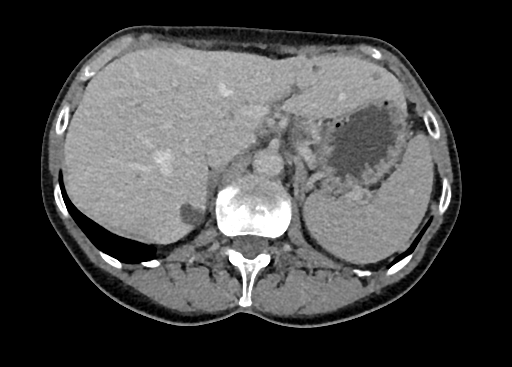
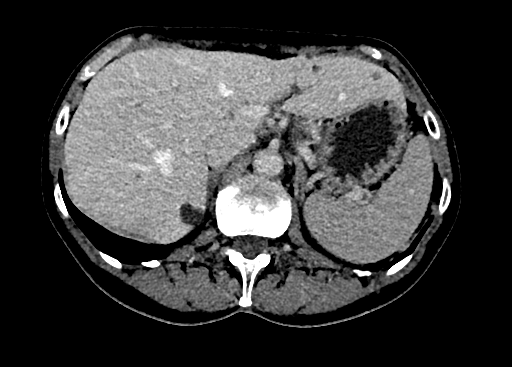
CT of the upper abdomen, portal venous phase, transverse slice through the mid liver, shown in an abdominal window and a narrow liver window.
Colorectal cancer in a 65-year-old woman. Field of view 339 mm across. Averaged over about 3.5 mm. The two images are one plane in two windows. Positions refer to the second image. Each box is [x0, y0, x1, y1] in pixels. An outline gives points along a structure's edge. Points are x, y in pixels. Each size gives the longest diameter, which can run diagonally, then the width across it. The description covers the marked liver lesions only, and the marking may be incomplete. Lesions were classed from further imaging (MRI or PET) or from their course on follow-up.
{"findings": "This slice shows three marked liver lesions. (1) Markedly hypoattenuating lesion, 16 by 13 mm, in the liver, subcapsular, outline 186,204 190,204 194,208 201,211 201,220 196,225 189,225 184,222 183,217 181,216 181,207. (2) Hypoattenuating lesion, 8 mm, in the left lobe, outline 376,71 381,73 381,78 377,81 372,80 371,78 371,73. (3) 5 mm hypoattenuating lesion in the left hepatic lobe, within [312, 65, 319, 72]. Lesions 2 and 3 are too small to characterize.", "appearance": "Lesion 1's attenuation is about 10 HU; the background liver is about 105 HU. Its margin is well defined.", "impression": "Three liver lesions, the largest 16 mm on this slice. All are hypoattenuating to the liver.", "outcome": "All of them proved benign."}